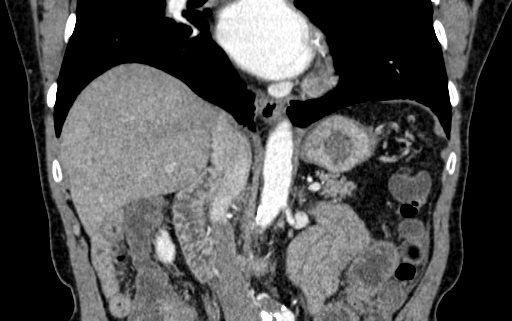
Contrast-enhanced CT of the liver, coronal reformat, soft-tissue window, W 350 L 50.
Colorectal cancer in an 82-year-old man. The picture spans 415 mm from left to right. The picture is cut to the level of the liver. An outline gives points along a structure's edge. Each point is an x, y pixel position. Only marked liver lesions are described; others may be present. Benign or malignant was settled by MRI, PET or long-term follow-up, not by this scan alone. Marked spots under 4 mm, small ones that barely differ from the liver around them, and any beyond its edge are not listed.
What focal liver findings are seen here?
No liver lesion is outlined on this plane.